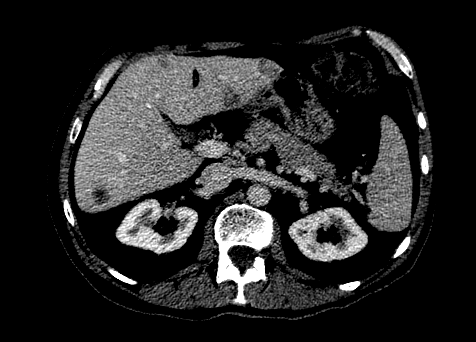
Portal venous abdominal CT, transverse slice, narrow liver window (level 100, width 160 HU).
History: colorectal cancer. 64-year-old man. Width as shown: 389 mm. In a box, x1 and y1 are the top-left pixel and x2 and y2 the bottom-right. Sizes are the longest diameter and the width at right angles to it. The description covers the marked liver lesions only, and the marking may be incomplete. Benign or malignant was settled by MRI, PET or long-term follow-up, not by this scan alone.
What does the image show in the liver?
Four focal liver lesions are marked on this slice. (1) 17 by 14 mm heterogeneous lesion in the left liver lobe, within x1=224 y1=89 x2=240 y2=108. (2) Ovoid mildly hypoattenuating focal lesion, 16 by 12 mm, about 80 HU, in the left liver lobe, with the slice passing through its inferior margin, within x1=261 y1=62 x2=278 y2=78. (3) Hypoattenuating lesion, 14 by 13 mm, about 50 HU, in the right lobe, within x1=93 y1=189 x2=109 y2=205. (4) Hypoattenuating focal lesion, 7 by 4 mm, in the liver, within x1=159 y1=60 x2=166 y2=66. Lesion 4 is too small to characterize.
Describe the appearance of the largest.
Most of lesion 1 measures between 55 and 80 HU, relative to about 100 HU in the background liver.
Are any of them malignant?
MRI, PET or follow-up imaging showed all of them to be benign.